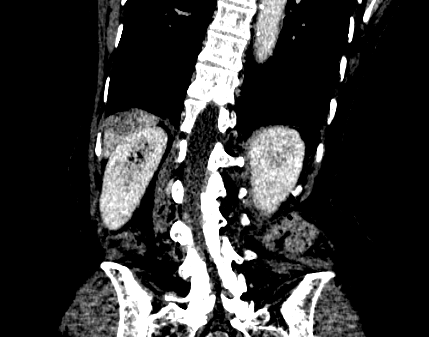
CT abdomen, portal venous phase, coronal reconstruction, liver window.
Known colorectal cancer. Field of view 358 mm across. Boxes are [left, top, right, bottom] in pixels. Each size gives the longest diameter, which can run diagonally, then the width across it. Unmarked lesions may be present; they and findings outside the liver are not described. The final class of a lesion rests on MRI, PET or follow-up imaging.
An ovoid hypoattenuating lesion is seen in the right liver lobe, subcapsular; it measures about 3.0 x 2.0 cm on this plane. Its attenuation is about 60 HU; the background liver is about 105 HU. Its bounding box is [107, 108, 141, 133]. It proved to be malignant.